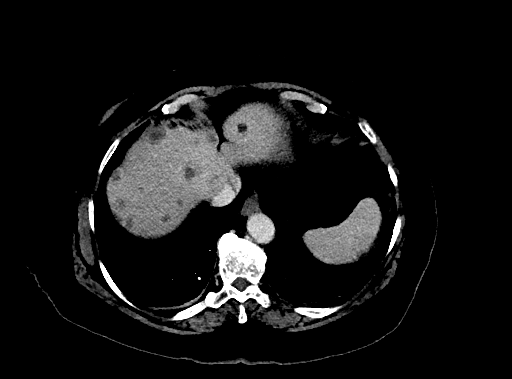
CT of the upper abdomen with intravenous contrast, portal venous phase, series of 6 axial images, cranial to caudal, narrow liver window (level 70, width 160 HU).
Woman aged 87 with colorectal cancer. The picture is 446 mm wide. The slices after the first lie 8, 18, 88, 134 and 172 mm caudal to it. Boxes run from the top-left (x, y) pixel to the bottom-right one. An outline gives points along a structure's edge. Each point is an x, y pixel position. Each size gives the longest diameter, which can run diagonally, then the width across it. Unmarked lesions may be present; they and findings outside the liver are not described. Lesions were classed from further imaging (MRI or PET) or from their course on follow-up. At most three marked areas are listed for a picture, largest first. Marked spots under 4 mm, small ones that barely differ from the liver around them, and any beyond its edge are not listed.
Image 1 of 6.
At least eight marked areas are seen in the liver on this slice. Some of them join outside this slice. (1) Hypoattenuating lesion, 1.8 x 1.5 cm, in the liver, subcapsular, within (145, 126) to (165, 143). (2) 1.1 x 0.9 cm hypoattenuating lesion in the liver, about 40 HU, within (185, 167) to (195, 178). (3) Markedly hypoattenuating focal lesion, 1.0 x 0.9 cm, about 10 HU, in the left lobe, within (237, 123) to (247, 132). Area 1's attenuation is about 40 HU; the background liver is about 75 HU. Areas 1 and 2 were malignant; area 3 was benign.
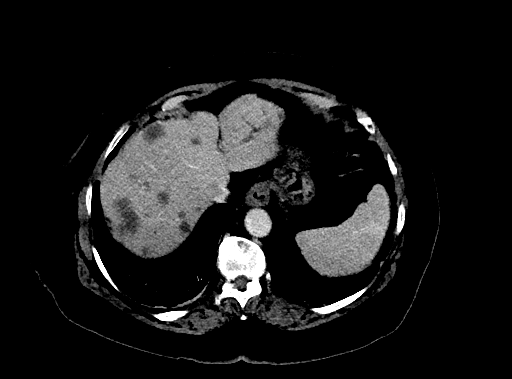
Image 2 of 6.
This slice shows at least seven marked liver lesions. (1) 3.4 x 2.4 cm hypoattenuating mass in the right lobe, within (114, 199) to (139, 236). (2) Hypoattenuating lesion, 1.9 x 1.4 cm, about 35 HU, in the liver, within (144, 124) to (163, 143). (3) 1.2 x 1.0 cm markedly hypoattenuating lesion in the right lobe, subcapsular, about 15 HU, within (179, 222) to (190, 235). Lesion 1 has about 40 HU lower attenuation than the background liver (35 versus 75 HU). All of them proved malignant.
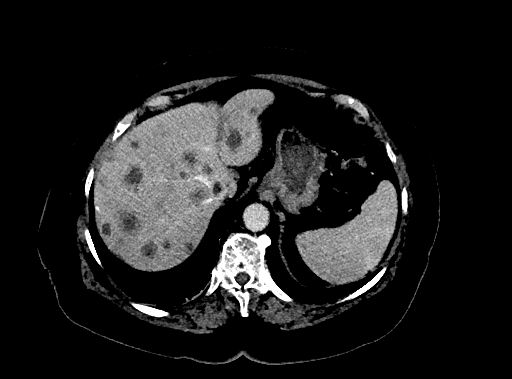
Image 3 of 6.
This slice shows many marked lesions scattered through the liver. (1) 2.9 x 1.9 cm heterogeneous focal lesion in the left liver lobe, outline 220,121 223,122 224,127 227,130 228,129 234,130 239,133 241,137 242,140 240,145 233,151 228,147 223,140 220,140 220,136 217,130 217,127. (2) 1.8 x 1.6 cm round hypoattenuating focal lesion in the right lobe, about 35 HU, within (121, 213) to (138, 232). (3) Hypoattenuating lesion, 1.7 x 1.3 cm, about 35 HU, in the right liver lobe, within (126, 167) to (141, 184). Lesion 1 measures mostly 30 to 65 HU, relative to about 80 HU in the background liver. Those listed proved to be malignant.
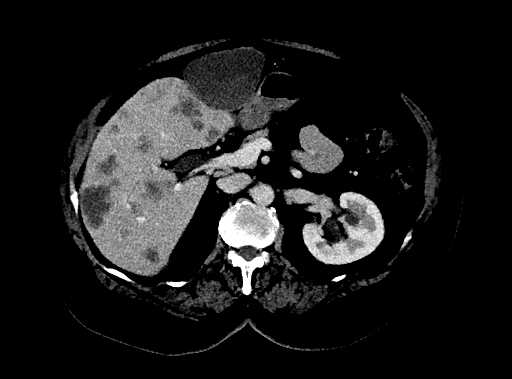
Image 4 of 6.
This slice shows at least nine marked areas in the liver. Areas 1 and 3 join outside this slice. (1) 7.1 x 5.4 cm oval markedly hypoattenuating focal lesion mostly in the left hepatic lobe, extending to the liver capsule, within (185, 47) to (263, 110). (2) Lobulated or irregular heterogeneous lesion, 6.7 x 2.9 cm, mostly 25 to 50 HU, in the right lobe, outline 109,155 113,155 116,159 117,167 111,177 116,179 118,184 110,187 109,208 103,214 100,225 94,228 90,226 85,219 82,200 83,191 84,189 92,186 109,184 109,178 99,175 96,169 98,164. (3) 2.5 x 1.8 cm oval hypoattenuating lesion in the liver, about 45 HU, within (172, 99) to (200, 119). Area 1 has about 65 HU lower attenuation than the background liver (15 versus 80 HU). All of them proved to be malignant.
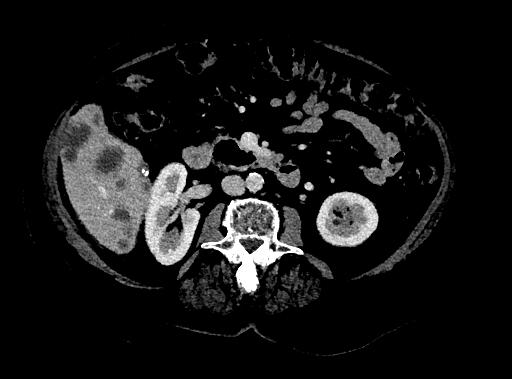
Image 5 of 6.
At least six marked liver lesions are seen on this slice. (1) Hypoattenuating mass lesion, 4.0 x 2.0 cm, in the right lobe, within (63, 120) to (90, 162). (2) Hypoattenuating lesion, 3.1 x 2.6 cm, about 30 HU, in the right liver lobe, within (95, 147) to (123, 177). (3) 2.8 x 1.6 cm heterogeneous lesion in the right lobe, mostly 30 to 60 HU, within (113, 207) to (132, 236). Lesion 1 measures about 30 HU relative to about 75 HU in the background liver. All of them proved to be malignant.
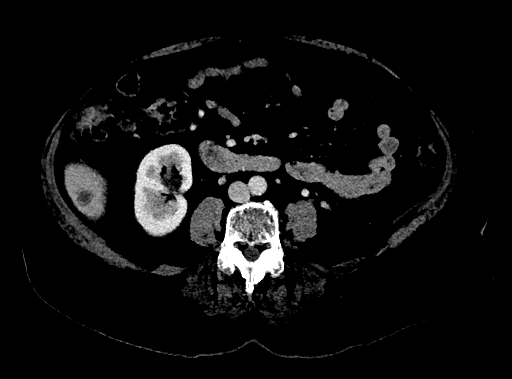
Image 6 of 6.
Round hypoattenuating lesion in the right lobe, about 1.6 x 1.5 cm. Its attenuation is about 35 HU; the adjacent liver is about 75 HU. Its bounding box is (76, 190) to (93, 206). It was classed as malignant.
Impression: Disseminated liver lesions, more than 15 in both lobes. Across all its slices, the largest extends 8.4 cm transverse, 6.6 cm anteroposterior and 5.6 cm craniocaudal, with a volume of about 110 mL.
Outcome: Both malignant and benign lesions are among them.